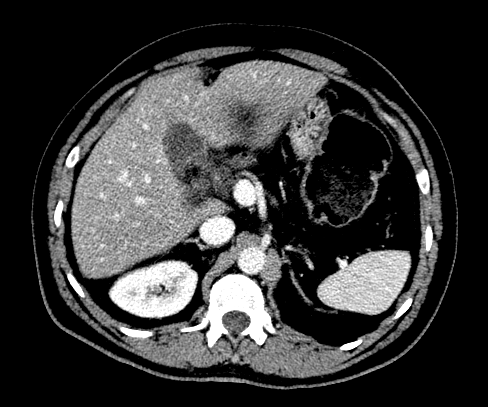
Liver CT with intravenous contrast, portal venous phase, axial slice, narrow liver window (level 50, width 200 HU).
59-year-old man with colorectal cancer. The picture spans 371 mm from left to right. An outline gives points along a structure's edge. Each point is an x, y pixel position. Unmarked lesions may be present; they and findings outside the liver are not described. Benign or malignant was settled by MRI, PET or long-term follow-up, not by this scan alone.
- Findings: Hypoattenuating lesion in the left liver lobe, subcapsular, about 9 by 7 mm.
- Position: Its edge follows 199,67 206,67 210,70 206,75 202,75.
- Impression: Hypoattenuating lesion in the left liver lobe, 9 mm on this slice.
- Outcome: MRI, PET or follow-up imaging showed it to be benign.